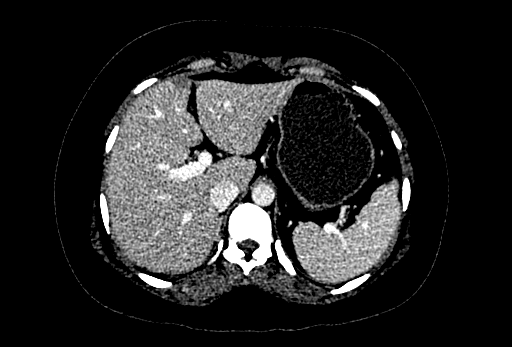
CT abdomen, portal venous phase, transverse slice, narrow liver window (level 100, width 200 HU).
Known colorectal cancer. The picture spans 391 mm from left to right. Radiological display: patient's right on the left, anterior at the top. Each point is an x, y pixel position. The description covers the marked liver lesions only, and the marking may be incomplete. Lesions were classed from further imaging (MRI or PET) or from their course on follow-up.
There is an oval hypoattenuating lesion in the liver, measuring about 12 by 8 mm. It has about 40 HU lower attenuation than the background liver (70 versus 110 HU). It lies at (182, 82). It was classed as benign.